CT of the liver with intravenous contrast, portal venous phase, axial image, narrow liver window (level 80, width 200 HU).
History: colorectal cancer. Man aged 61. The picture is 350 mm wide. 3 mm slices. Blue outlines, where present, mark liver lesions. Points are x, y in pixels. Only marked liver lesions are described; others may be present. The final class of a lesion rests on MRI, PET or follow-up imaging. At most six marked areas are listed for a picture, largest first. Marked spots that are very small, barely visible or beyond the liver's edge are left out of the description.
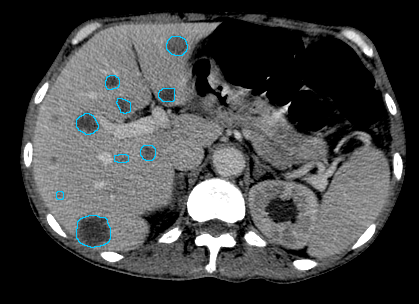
- Findings: At least eight marked liver lesions are seen on this slice. (1) 29 by 28 mm round hypoattenuating lesion in the right liver lobe, at (93, 231). (2) Rounded hypoattenuating focal lesion, 18 by 15 mm, in the right lobe, at (86, 123). (3) Round hypoattenuating lesion, 17 by 15 mm, in the left hepatic lobe, at (176, 45). (4) Hypoattenuating focal lesion, 12 by 12 mm, in the right lobe, at (148, 152). (5) Hypoattenuating lesion, 13 by 11 mm, in the liver, at (166, 94). (6) Rounded hypoattenuating lesion, 12 by 11 mm, in the right hepatic lobe, at (112, 82).
- Appearance: Lesion 1 has about 65 HU lower attenuation than the background liver (25 versus 90 HU).
- Impression: Multiple liver lesions in both lobes, up to 29 mm here. All are hypoattenuating to the liver.
- Outcome: All of them were malignant.